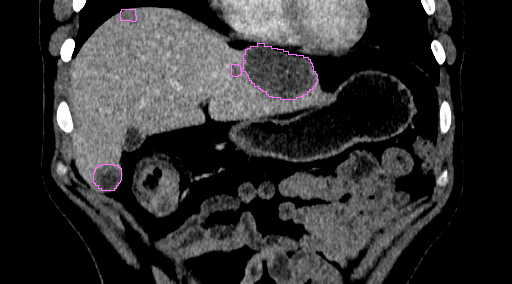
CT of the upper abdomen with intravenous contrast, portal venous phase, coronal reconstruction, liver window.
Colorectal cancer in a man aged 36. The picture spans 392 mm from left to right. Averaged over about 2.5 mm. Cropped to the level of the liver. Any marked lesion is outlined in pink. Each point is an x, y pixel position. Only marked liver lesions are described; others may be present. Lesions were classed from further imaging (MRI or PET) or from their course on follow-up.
This plane shows four marked areas in the liver. Areas 1 and 4 are parts of one outlined lesion. (1) 59 x 38 mm ovoid hypoattenuating lesion in the left lobe, extending to the liver capsule, at (287, 76). (2) 21 x 20 mm heterogeneous lesion in the right liver lobe, subcapsular, mostly 20 to 50 HU, at (107, 177). (3) Ovoid hypoattenuating lesion, 11 x 7 mm, in the right lobe, subcapsular, with the plane passing through its anterior margin, at (126, 14). (4) 7 x 5 mm hypoattenuating lesion in the left hepatic lobe, at (236, 71). Area 1's attenuation is about 35 HU; the background liver is about 85 HU. MRI, PET or follow-up imaging showed all of them to be malignant.